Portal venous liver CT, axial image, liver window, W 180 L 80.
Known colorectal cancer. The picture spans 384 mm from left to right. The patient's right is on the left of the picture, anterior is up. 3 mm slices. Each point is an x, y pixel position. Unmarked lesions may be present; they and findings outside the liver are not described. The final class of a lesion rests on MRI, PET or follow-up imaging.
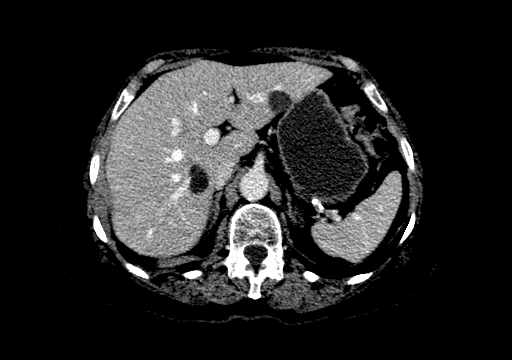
Findings: Two focal liver lesions are marked on this slice. (1) Markedly hypoattenuating focal lesion, 23 by 15 mm, in the liver, at (199, 183). (2) Round hypoattenuating focal lesion, 18 by 17 mm, about 25 HU, in the left liver lobe, at (279, 102). Lesion 1 has about 90 HU lower attenuation than the background liver (5 versus 95 HU). Its margin is well defined.
Conclusion: Two liver lesions, the larger 23 mm on this slice.
Outcome: Both were classed as benign on MRI, PET or follow-up.